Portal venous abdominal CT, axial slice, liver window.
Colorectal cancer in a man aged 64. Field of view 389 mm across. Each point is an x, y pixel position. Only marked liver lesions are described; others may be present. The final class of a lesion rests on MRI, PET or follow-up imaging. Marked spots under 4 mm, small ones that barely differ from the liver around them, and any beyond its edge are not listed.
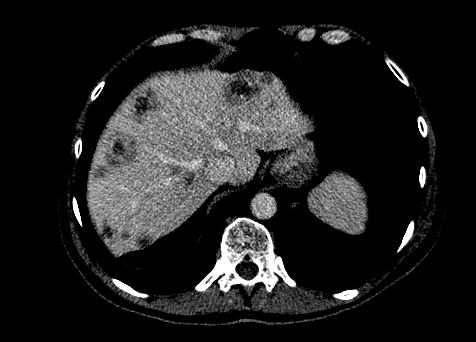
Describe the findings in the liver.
At least ten marked liver lesions are seen on this slice.
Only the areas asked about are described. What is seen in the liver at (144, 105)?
Heterogeneous focal lesion in the liver, about 28 by 20 mm. Most of it measures between 40 and 70 HU, relative to about 105 HU in the background liver. On further imaging or long-term follow-up, it proved benign.
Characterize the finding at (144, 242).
Hypoattenuating lesion in the right lobe, subcapsular, about 13 by 11 mm. Its attenuation is about 45 HU; the background liver is about 100 HU. It proved benign.
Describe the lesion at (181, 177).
Ovoid heterogeneous lesion in the liver, about 24 by 16 mm. Most of it measures between 60 and 100 HU, relative to about 100 HU in the background liver. It proved to be benign.